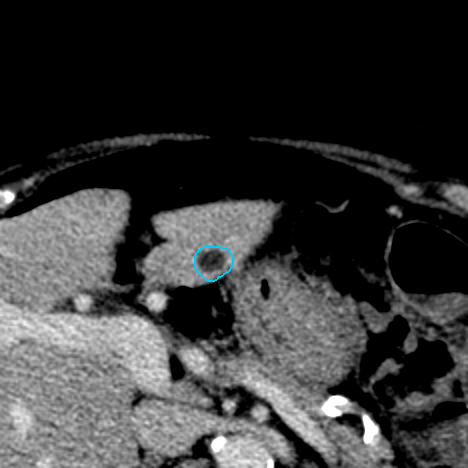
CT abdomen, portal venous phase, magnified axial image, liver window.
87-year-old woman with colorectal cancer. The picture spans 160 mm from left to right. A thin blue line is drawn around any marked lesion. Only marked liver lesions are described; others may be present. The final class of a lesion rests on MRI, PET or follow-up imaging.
Findings: There is a hypoattenuating focal lesion in the left lobe, measuring about 1.0 x 0.8 cm.
IMPRESSION: Hypoattenuating focal lesion in the left lobe, 1.0 cm on this slice.
Final class: Malignant lesion.